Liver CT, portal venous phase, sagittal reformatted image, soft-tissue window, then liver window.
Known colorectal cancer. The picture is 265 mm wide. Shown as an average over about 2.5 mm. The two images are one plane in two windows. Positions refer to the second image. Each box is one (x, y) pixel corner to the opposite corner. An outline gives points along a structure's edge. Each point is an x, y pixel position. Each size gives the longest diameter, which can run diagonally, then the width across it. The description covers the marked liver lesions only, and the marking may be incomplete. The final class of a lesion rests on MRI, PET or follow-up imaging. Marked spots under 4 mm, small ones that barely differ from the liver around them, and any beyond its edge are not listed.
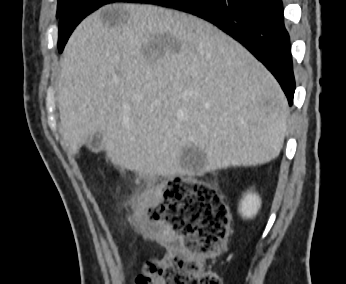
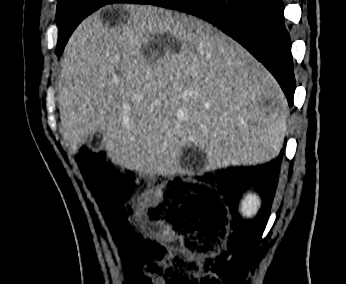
Liver: This plane shows at least four marked areas in the liver. Areas 3 and 4 are parts of one outlined lesion. (1) 2.3 x 1.9 cm round hypoattenuating focal lesion in the right liver lobe, anteriorly, subcapsular, within (99, 3) to (127, 26). (2) Rounded hypoattenuating focal lesion, 2.1 x 2.0 cm, in the right hepatic lobe, within (181, 144) to (206, 171). (3) 2.5 x 1.5 cm hypoattenuating lesion in the right liver lobe, with the plane passing through its left margin, within (150, 33) to (181, 54). (4) Hypoattenuating lesion, 1.3 x 1.3 cm, in the right hepatic lobe, posteriorly, with the plane passing through its left margin, outline 268,94 269,96 275,96 278,104 274,106 273,109 270,109 268,113 266,113 265,111 269,110 270,107 262,106 260,102 262,101 262,97 267,96. Area 1's attenuation is about 35 HU; the background liver is about 85 HU.
Summary: Multiple liver lesions in the right lobe, up to 2.5 cm here. All are hypoattenuating to the liver.
Final classification: All of them were malignant.